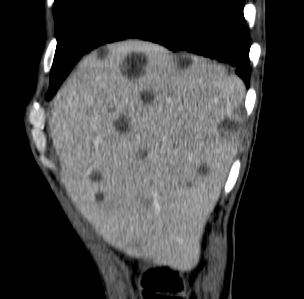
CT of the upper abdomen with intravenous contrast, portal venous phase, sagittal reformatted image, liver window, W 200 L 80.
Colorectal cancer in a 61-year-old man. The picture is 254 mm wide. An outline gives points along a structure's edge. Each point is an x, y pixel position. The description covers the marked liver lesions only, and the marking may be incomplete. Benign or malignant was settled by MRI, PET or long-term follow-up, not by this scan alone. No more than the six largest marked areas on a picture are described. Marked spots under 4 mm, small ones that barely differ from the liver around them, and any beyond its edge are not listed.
FINDINGS: This plane shows at least 12 marked liver lesions. (1) Hypoattenuating lesion, 2.8 x 2.3 cm, in the right lobe, outline 131,50 143,50 143,52 146,53 148,57 146,71 142,74 142,76 138,76 135,80 129,80 128,78 126,78 122,73 121,68 121,62 123,61 125,55 130,53. (2) Hypoattenuating lesion, 1.8 x 1.4 cm, about 40 HU, in the right lobe, with the plane passing through its right margin, outline 231,117 238,117 238,119 240,120 240,126 237,133 222,133 221,126 222,120 230,120. (3) 1.5 x 1.3 cm round hypoattenuating focal lesion in the right lobe, about 35 HU, outline 177,55 191,55 193,61 187,68 178,68 176,61. (4) 1.4 x 1.3 cm hypoattenuating focal lesion in the right liver lobe, about 35 HU, outline 120,115 124,115 129,120 130,126 127,129 127,131 119,131 119,129 115,126 114,120 117,120. (5) Hypoattenuating focal lesion, 1.4 x 1.2 cm, about 40 HU, in the right lobe, subcapsular, outline 100,45 106,45 106,47 109,48 109,54 105,56 104,59 97,59 96,55 94,54 95,48 99,48. (6) Hypoattenuating lesion, 1.4 x 1.1 cm, about 35 HU, in the right liver lobe, outline 141,91 152,91 154,97 151,104 146,104 144,100 140,97. Lesion 1 measures about 30 HU relative to about 90 HU in the background liver. Its center has lower attenuation than its periphery.
IMPRESSION: Multiple liver lesions in the right lobe, up to 2.8 cm here. All are hypoattenuating to the liver.
Outcome: On further imaging or long-term follow-up, all of them proved malignant.